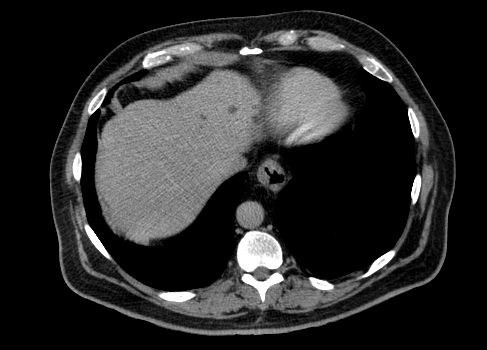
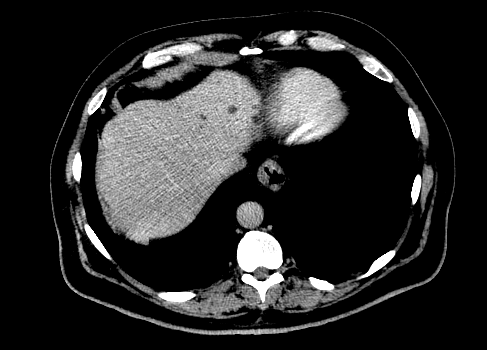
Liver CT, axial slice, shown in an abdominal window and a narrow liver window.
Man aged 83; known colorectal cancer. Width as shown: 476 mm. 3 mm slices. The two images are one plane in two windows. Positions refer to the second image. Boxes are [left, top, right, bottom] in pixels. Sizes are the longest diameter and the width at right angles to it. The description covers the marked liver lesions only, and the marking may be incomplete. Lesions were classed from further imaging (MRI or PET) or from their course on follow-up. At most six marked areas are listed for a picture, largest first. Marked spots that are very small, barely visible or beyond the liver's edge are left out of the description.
- Findings: At least three marked liver lesions are seen on this slice. (1) 1.1 x 1.0 cm markedly hypoattenuating lesion in the left lobe, within [228, 104, 238, 114]. (2) Hypoattenuating lesion, 0.7 x 0.5 cm, in the liver, within [200, 114, 206, 119]. (3) Hypoattenuating lesion, 0.4 cm, in the left lobe, within [253, 105, 256, 108]. Lesions 2 and 3 are under 1 cm, too small to characterize on CT.
- Appearance: Lesion 1's attenuation is about 15 HU; the adjacent liver is about 75 HU. It is well defined.
- Impression: Multiple liver lesions, up to 1.1 cm here. All are hypoattenuating to the liver.
- Outcome: All of them were benign.